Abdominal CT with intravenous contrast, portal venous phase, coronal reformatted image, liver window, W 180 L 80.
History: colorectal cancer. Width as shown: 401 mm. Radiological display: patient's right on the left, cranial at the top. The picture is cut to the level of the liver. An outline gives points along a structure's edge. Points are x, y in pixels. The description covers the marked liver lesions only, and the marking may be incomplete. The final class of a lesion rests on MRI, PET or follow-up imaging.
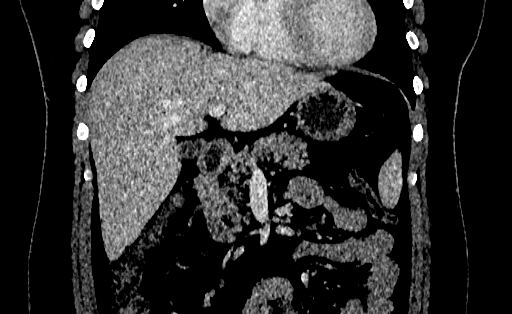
No liver lesion was outlined on this plane.